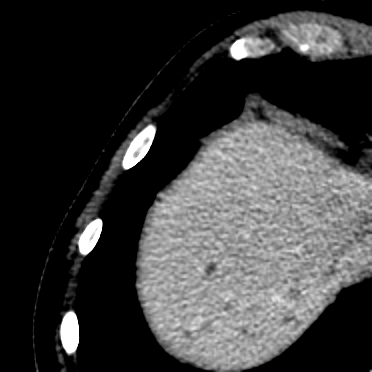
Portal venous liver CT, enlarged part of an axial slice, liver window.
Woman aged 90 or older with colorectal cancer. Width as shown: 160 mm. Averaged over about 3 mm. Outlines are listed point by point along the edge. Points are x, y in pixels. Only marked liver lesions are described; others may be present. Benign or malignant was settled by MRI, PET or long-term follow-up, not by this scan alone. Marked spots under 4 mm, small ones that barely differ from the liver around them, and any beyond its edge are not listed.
There is a hypoattenuating focal lesion in the right lobe, measuring about 7 mm. It is too small to characterize. Its outline runs through (208, 262) (217, 264) (215, 277) (208, 277) (204, 273). MRI, PET or follow-up imaging showed it to be benign.